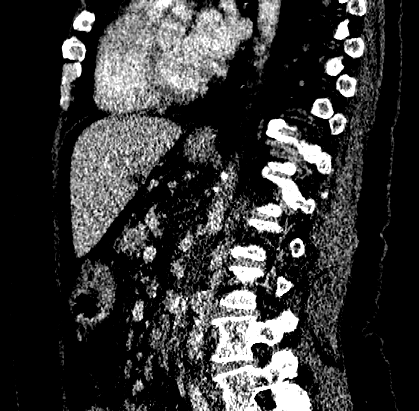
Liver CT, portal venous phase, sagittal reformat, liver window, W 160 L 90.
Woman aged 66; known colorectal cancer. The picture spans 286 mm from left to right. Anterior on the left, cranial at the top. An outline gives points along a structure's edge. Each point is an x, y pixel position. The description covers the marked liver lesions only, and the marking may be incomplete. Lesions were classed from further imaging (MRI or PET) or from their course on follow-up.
Description: This plane shows a hypoattenuating lesion of about 9 mm in the left lobe, subcapsular. It is too small to characterize on this CT alone. Outline: 131,174 142,174 140,177 142,182 132,183.
Conclusion: Hypoattenuating lesion of 9 mm in the left lobe.
Outcome: On further imaging or long-term follow-up, it proved benign.